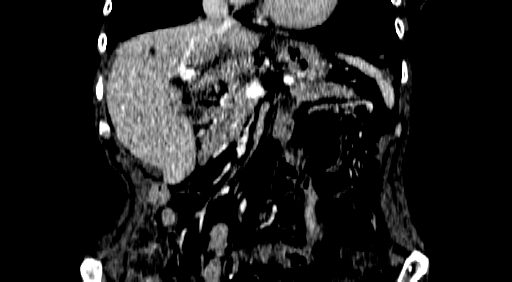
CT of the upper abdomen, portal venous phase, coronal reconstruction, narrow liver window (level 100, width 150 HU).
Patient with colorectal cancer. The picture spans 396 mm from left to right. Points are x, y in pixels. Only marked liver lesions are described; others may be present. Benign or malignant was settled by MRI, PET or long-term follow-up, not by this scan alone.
Liver: This plane shows a hypoattenuating lesion of about 0.8 cm in the right hepatic lobe. It is under 1 cm, too small to characterize on CT. Position: (152, 51).
Impression: Hypoattenuating lesion in the right hepatic lobe, up to 0.8 cm here.
Outcome: On further imaging or long-term follow-up, it proved benign.